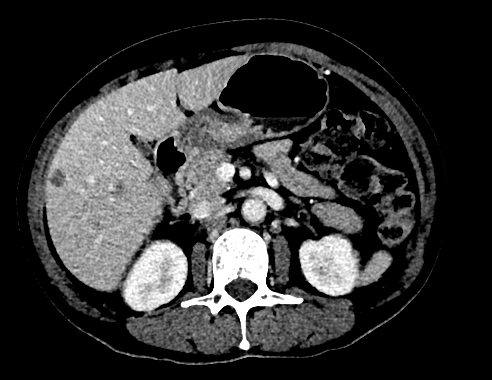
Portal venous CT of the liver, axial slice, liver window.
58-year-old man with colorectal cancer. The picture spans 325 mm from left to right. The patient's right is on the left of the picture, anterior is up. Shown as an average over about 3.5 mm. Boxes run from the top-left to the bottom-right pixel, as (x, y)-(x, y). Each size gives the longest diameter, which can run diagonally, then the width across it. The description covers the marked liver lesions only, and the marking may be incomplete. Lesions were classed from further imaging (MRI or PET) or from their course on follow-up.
Two marked liver lesions are seen on this slice. (1) 14 x 13 mm rounded hypoattenuating lesion in the right liver lobe, within (48, 166)-(67, 188). (2) Oval hypoattenuating lesion, 14 x 11 mm, in the right hepatic lobe, with the slice passing through its superior margin, within (111, 177)-(127, 198). Lesion 1 has about 45 HU lower attenuation than the background liver (60 versus 105 HU). Both were classed as malignant.